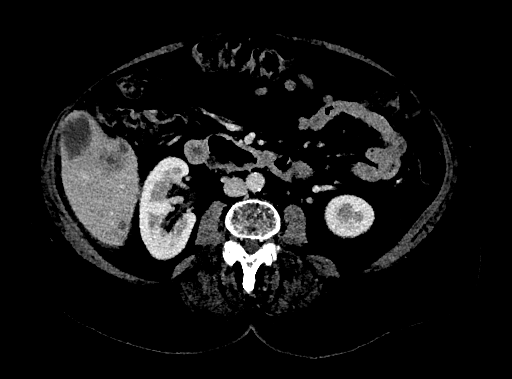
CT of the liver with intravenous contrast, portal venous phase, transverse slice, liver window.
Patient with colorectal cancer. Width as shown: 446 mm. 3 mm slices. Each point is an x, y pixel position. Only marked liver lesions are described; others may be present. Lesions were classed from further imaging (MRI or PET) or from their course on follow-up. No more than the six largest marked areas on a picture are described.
Findings: Three marked liver lesions are seen on this slice. (1) 41 by 28 mm oval hypoattenuating lesion in the right hepatic lobe, at (77, 134). (2) 29 by 22 mm hypoattenuating lesion in the right hepatic lobe, at (112, 162). (3) 8 mm hypoattenuating lesion in the right hepatic lobe, with the slice passing through its inferior margin, at (123, 226). Lesion 1 measures about 25 HU relative to about 75 HU in the background liver.
Impression: Multiple liver lesions in the right lobe, up to 41 mm here. All are hypoattenuating to the liver.
Outcome: MRI, PET or follow-up imaging showed all of them to be malignant.